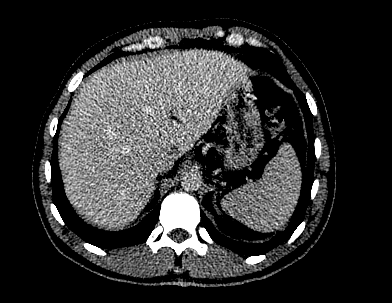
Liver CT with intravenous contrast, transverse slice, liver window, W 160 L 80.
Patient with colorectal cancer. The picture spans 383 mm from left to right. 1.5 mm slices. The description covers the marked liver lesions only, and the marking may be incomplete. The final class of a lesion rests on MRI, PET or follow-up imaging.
Liver: Hypoattenuating focal lesion in the liver, about 16 x 14 mm. It has about 30 HU lower attenuation than the background liver (55 versus 85 HU).
IMPRESSION: Hypoattenuating focal lesion of 16 mm in the liver.
Final classification: Malignant.